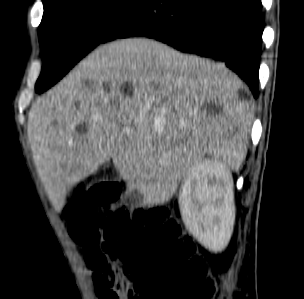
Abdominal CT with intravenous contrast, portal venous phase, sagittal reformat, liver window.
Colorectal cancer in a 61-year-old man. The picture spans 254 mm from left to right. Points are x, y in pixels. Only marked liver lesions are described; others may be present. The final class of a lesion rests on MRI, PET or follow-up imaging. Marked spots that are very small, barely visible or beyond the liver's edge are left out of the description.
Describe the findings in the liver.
At least ten marked areas are seen in the liver on this plane.
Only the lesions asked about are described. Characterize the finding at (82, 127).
Hypoattenuating lesion in the right liver lobe, about 12 by 11 mm. It measures about 40 HU relative to about 90 HU in the background liver. It proved malignant.
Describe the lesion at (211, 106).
Hypoattenuating focal lesion in the right liver lobe, about 16 by 12 mm. This plane passes through the right margin of the lesion. Its attenuation is about 45 HU; the background liver is about 85 HU. It proved to be malignant.
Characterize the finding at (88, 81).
Hypoattenuating lesion in the right hepatic lobe, about 10 by 8 mm. This is a plane through the left margin of the lesion. It has about 25 HU lower attenuation than the background liver (65 versus 90 HU). It proved to be malignant.